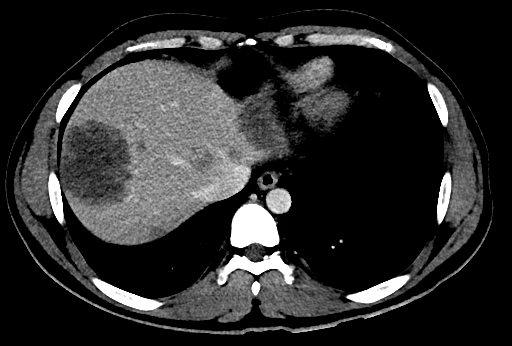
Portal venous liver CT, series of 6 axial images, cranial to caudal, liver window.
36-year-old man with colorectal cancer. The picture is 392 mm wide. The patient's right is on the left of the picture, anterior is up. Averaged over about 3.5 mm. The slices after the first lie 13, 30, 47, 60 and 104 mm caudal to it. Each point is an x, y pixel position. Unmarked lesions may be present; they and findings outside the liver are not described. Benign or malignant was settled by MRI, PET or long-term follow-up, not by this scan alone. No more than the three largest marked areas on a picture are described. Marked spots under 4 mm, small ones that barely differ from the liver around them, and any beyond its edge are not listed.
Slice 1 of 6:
Six marked liver lesions are seen on this slice. (1) 68 by 59 mm rounded heterogeneous lesion in the right liver lobe, extending to the liver capsule, at (93, 167). (2) Hypoattenuating lesion, 53 by 46 mm, about 35 HU, in the liver, extending to the liver capsule, at (259, 121). (3) Hypoattenuating lesion, 15 by 8 mm, about 60 HU, in the liver, with the slice passing through its inferior margin, at (202, 163). Lesion 1 measures mostly 20 to 40 HU, relative to about 85 HU in the background liver.
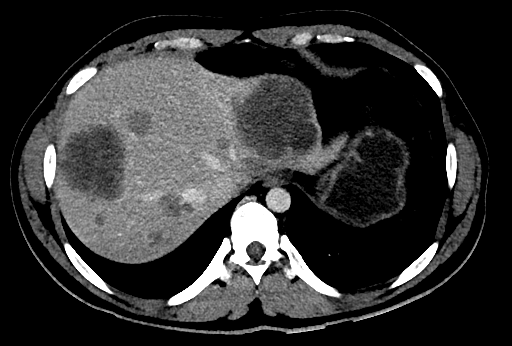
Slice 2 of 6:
This slice shows at least six marked liver lesions. (1) Heterogeneous mass lesion, 76 by 73 mm, in the liver, extending to the liver capsule, at (276, 121). (2) Rounded hypoattenuating lesion, 58 by 55 mm, about 35 HU, in the right liver lobe, at (93, 160). (3) Rounded hypoattenuating focal lesion, 19 by 18 mm, about 60 HU, in the right lobe, at (139, 122). Most of lesion 1 measures between 20 and 40 HU, relative to about 85 HU in the background liver.
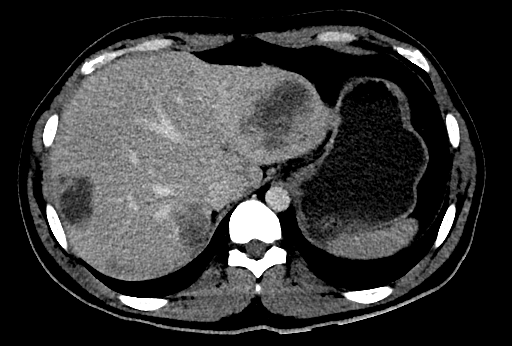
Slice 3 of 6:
Four marked areas are seen in the liver on this slice. Some of them join outside this slice. (1) 59 by 47 mm hypoattenuating mass lesion mainly in the left lobe, at (276, 114). (2) 41 by 33 mm heterogeneous lesion in the right lobe, mostly 20 to 45 HU, at (76, 198). (3) Hypoattenuating lesion, 32 by 26 mm, about 55 HU, mainly in the right lobe, at (194, 227). Area 1 measures about 40 HU relative to about 85 HU in the background liver.
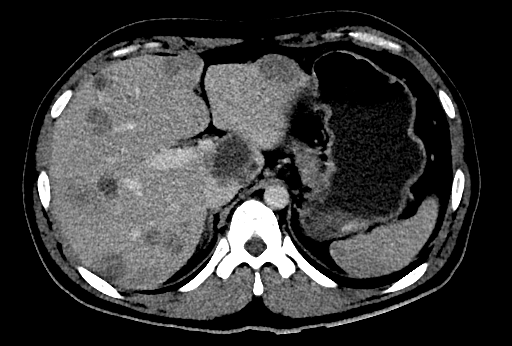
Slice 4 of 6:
This slice shows at least ten marked areas in the liver. Some of them are parts of one outlined lesion. (1) Heterogeneous lesion, 38 by 34 mm, in the liver, at (235, 160). (2) 26 by 24 mm round hypoattenuating focal lesion in the right lobe, posteriorly, about 55 HU, at (111, 266). (3) Ovoid hypoattenuating lesion, 24 by 17 mm, about 60 HU, in the right liver lobe, at (101, 122). Area 1's attenuation varies from about 25 to 50 HU, relative to about 90 HU in the background liver.
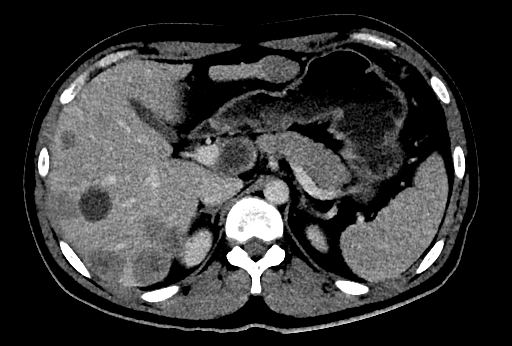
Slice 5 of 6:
Seven marked areas are seen in the liver on this slice. Areas 1 and 2 join outside this slice. (1) Round hypoattenuating lesion, 27 by 26 mm, in the right lobe, at (95, 204). (2) Ovoid hypoattenuating lesion, 29 by 21 mm, about 55 HU, in the right liver lobe, posteriorly, at (105, 263). (3) 27 by 23 mm hypoattenuating lesion in the right lobe, posteriorly, about 55 HU, at (148, 264). Area 1 has about 65 HU lower attenuation than the background liver (25 versus 90 HU). It is well circumscribed.
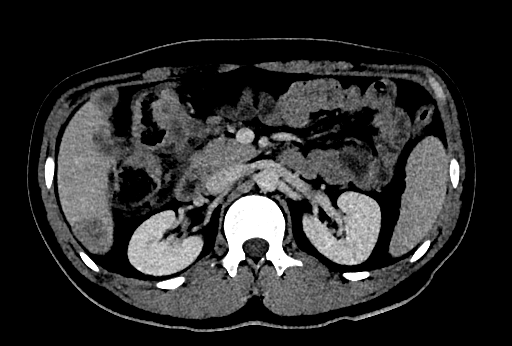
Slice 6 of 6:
This slice shows three marked areas in the liver. Areas 1 and 2 are parts of one outlined lesion. (1) Ovoid hypoattenuating focal lesion, 26 by 20 mm, in the right lobe, posteriorly, with the slice passing through its inferior margin, at (94, 231). (2) 23 by 14 mm hypoattenuating lesion in the right hepatic lobe, about 40 HU, with the slice passing through its inferior margin, at (106, 145). (3) Hypoattenuating lesion, 14 by 12 mm, about 30 HU, in the right hepatic lobe, anteriorly, subcapsular, at (107, 100). Area 1's attenuation is about 55 HU; the background liver is about 80 HU.
Conclusion: More than 15 liver lesions are marked in the scan in both lobes. The largest has a longest axial diameter of 98 mm over all slices and a craniocaudal extent of 142 mm; its volume is about 210 mL.
Outcome: On further imaging or long-term follow-up, all of them proved malignant.